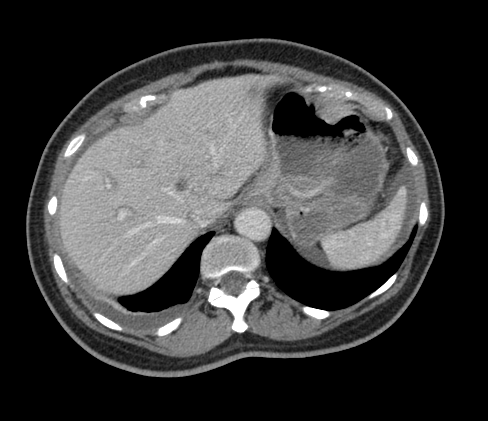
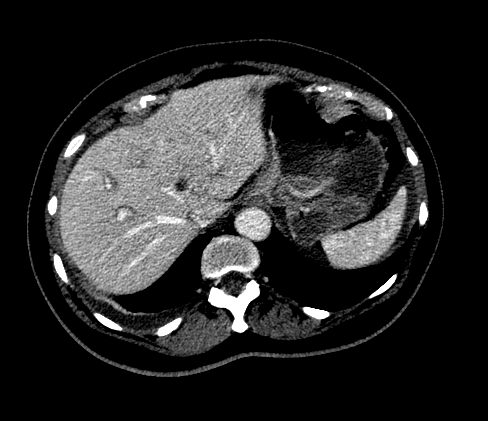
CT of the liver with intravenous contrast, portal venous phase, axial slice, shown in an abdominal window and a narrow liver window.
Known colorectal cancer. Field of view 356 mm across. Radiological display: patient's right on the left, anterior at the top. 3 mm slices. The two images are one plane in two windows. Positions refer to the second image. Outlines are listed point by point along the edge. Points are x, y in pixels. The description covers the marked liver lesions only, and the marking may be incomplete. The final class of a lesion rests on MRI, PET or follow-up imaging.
This slice shows a round hypoattenuating lesion of about 1.1 x 1.0 cm in the liver. It measures about 30 HU relative to about 100 HU in the background liver. It is well defined. Its outline runs through (180, 177) (187, 180) (186, 184) (188, 188) (183, 191) (176, 191) (174, 184). It was classed as benign.